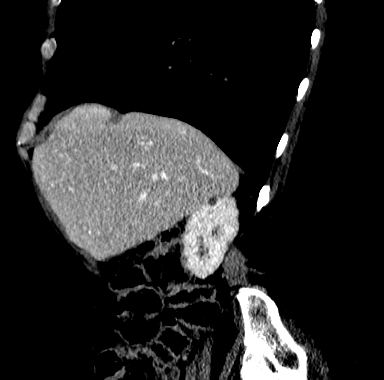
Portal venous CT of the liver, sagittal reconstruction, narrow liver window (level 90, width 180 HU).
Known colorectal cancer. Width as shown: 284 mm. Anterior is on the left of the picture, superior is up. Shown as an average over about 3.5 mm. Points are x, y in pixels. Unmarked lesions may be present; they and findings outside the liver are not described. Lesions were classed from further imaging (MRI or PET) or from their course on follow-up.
Liver: No focal lesion was marked in the liver shown. Liver attenuation is about 100 HU.